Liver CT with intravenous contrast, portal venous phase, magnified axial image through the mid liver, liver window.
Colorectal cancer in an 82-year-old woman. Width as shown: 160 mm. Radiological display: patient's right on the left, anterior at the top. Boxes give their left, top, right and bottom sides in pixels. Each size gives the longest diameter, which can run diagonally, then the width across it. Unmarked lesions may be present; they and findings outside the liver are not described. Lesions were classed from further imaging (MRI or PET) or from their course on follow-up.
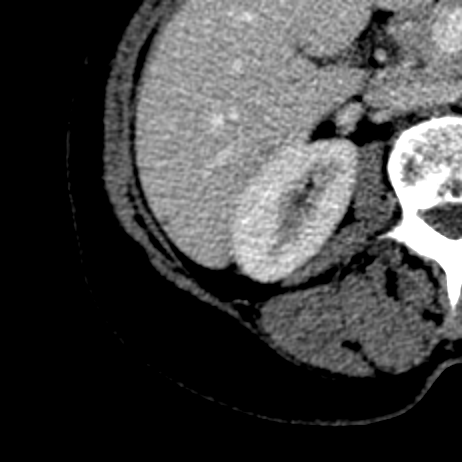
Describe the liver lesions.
A hypoattenuating focal lesion is seen in the right hepatic lobe, posteriorly; it measures about 4 mm on this slice.
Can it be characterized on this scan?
It is too small to characterize on this CT alone.
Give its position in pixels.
Location on the image: left=162, top=216, right=171, bottom=227.
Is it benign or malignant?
On further imaging or long-term follow-up, it proved benign.